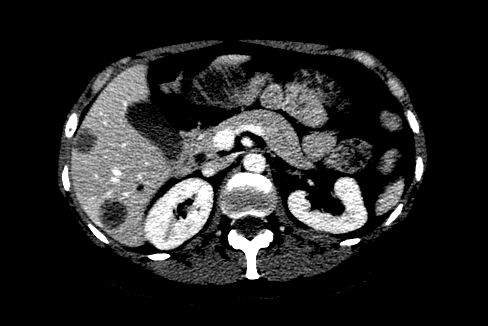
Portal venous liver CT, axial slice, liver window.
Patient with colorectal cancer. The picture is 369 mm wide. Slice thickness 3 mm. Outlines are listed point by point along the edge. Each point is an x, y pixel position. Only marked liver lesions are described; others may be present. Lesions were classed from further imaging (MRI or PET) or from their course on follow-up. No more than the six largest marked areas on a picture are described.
Description: Three marked liver lesions are seen on this slice. (1) Rounded hypoattenuating lesion, 23 by 22 mm, in the right liver lobe, posteriorly, outline 108,199 119,200 128,208 127,218 119,227 115,229 111,229 103,225 99,217 100,208 102,204. (2) 18 by 15 mm hypoattenuating lesion in the right hepatic lobe, about 55 HU, outline 84,129 86,129 90,134 95,137 95,144 92,150 88,153 80,152 75,146 79,134. (3) Hypoattenuating lesion, 8 by 6 mm, in the right hepatic lobe, outline 140,183 145,185 145,188 141,192 137,190 138,184. Lesion 3 is too small to characterize on this CT alone. Lesion 1 has about 55 HU lower attenuation than the background liver (45 versus 100 HU).
Impression: Three liver lesions in the right lobe, the largest 23 mm on this slice. All are hypoattenuating to the liver.
Outcome: Lesions 1 and 2 were malignant; lesion 3 was benign.